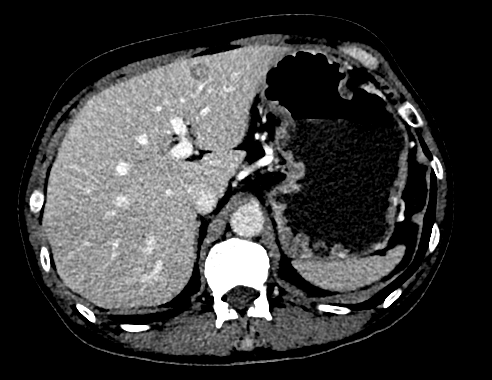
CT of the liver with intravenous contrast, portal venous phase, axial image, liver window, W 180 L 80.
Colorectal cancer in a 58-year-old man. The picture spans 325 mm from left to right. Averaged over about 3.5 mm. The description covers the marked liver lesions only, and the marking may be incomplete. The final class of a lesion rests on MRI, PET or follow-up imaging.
A round hypoattenuating lesion is seen in the left hepatic lobe; it measures about 15 x 14 mm on this slice. Its attenuation is about 90 HU; the background liver is about 110 HU. It proved to be malignant.